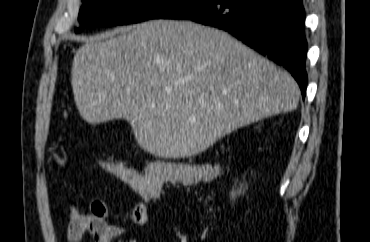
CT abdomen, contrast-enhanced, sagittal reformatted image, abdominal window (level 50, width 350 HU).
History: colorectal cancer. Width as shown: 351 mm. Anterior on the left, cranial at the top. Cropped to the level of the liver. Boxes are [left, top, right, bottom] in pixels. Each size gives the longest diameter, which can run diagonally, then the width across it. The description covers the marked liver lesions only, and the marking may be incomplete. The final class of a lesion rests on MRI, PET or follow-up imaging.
{"findings": "No liver lesion was outlined on this plane."}